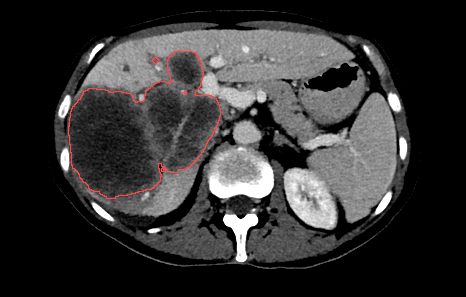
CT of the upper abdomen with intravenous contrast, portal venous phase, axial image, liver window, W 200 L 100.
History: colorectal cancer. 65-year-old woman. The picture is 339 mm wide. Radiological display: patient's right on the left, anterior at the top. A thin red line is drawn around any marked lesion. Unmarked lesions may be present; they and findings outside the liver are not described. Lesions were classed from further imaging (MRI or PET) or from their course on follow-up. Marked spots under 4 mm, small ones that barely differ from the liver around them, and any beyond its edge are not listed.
- Findings: A heterogeneous lesion is seen mainly in the right lobe; it measures about 12.4 x 9.4 cm on this slice.
- Appearance: It measures mostly 25 to 60 HU, relative to about 110 HU in the background liver.
- Impression: Heterogeneous lesion of 12.4 cm mainly in the right lobe.
- Outcome: MRI, PET or follow-up imaging showed it to be malignant.